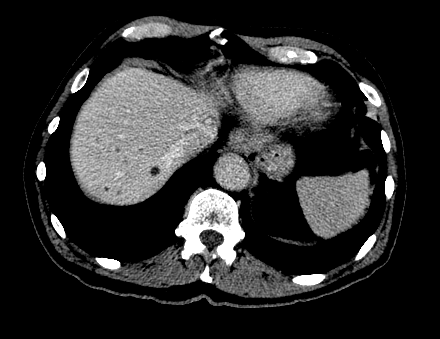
Portal venous abdominal CT, axial slice, narrow liver window (level 120, width 180 HU).
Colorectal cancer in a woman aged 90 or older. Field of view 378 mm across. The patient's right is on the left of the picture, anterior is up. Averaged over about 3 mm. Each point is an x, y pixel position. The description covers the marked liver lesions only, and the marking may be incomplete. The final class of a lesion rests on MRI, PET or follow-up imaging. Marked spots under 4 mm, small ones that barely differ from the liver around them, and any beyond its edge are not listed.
{"findings": "This slice shows at least three marked liver lesions. (1) 10 by 8 mm hypoattenuating lesion in the right liver lobe, at (155, 171). (2) Hypoattenuating lesion, 6 mm, in the right liver lobe, at (117, 148). (3) Hypoattenuating lesion, 5 mm, in the right lobe, at (106, 189). Lesions 2 and 3 are too small to characterize on this CT alone.", "impression": "Multiple liver lesions in the right lobe, up to 10 mm here. All are hypoattenuating to the liver.", "outcome": "All of them proved benign."}